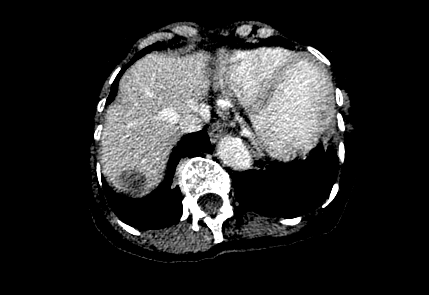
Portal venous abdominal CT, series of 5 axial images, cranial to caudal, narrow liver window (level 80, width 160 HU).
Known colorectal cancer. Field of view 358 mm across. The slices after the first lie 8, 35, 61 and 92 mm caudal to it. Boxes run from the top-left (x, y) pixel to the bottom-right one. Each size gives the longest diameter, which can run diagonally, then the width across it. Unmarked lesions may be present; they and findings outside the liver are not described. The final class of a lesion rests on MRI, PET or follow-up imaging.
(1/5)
Two marked liver lesions are seen on this slice. (1) Heterogeneous focal lesion, 28 x 24 mm, in the right hepatic lobe, subcapsular, within (114, 168) to (146, 196). (2) 20 x 10 mm hypoattenuating focal lesion in the left lobe, with the slice passing through its superior margin, within (203, 56) to (214, 79). Lesion 1 measures mostly 40 to 70 HU, relative to about 100 HU in the background liver. Both proved to be malignant.
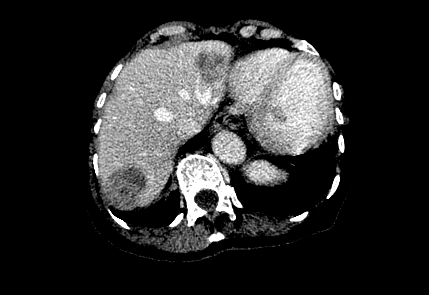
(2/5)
Two focal liver lesions are marked on this slice. (1) 37 x 33 mm rounded hypoattenuating mass in the right liver lobe, within (104, 168) to (147, 208). (2) 29 x 27 mm hypoattenuating lesion in the left liver lobe, within (195, 48) to (226, 82). Lesion 1 has about 40 HU lower attenuation than the background liver (60 versus 100 HU). Both proved malignant.
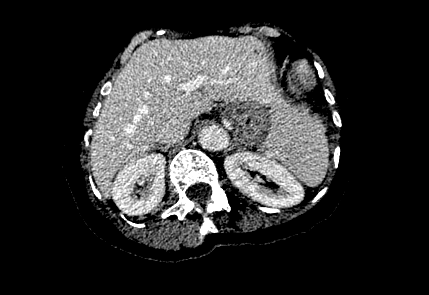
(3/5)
There is a hypoattenuating lesion in the left lobe, measuring about 7 x 5 mm. It is too small to characterize on this CT alone. Location on the image: (253, 48) to (259, 56). On further imaging or long-term follow-up, it proved benign.
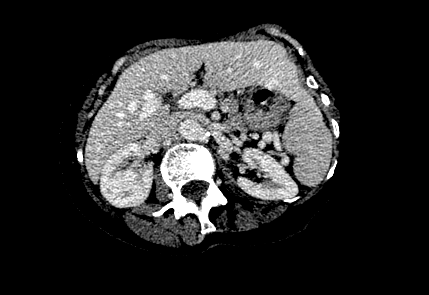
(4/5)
No liver lesion is outlined on this slice.
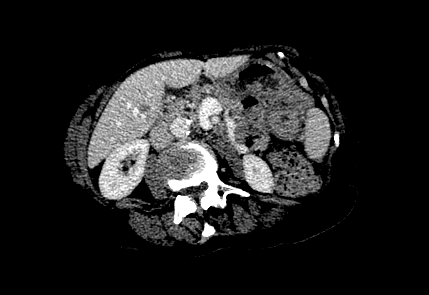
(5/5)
Rounded hypoattenuating lesion in the liver, about 10 x 9 mm. It measures about 70 HU relative to about 105 HU in the background liver. Location on the image: (138, 102) to (150, 112). It was classed as malignant.
Impression: The scan shows four marked liver lesions in both lobes. Over all its slices, the largest spans 37 mm transverse, 38 mm anteroposterior and 30 mm craniocaudal, volume about 15 mL. The combined volume of the marked lesions is about 24 mL.
Outcome: Of these, three were classed as malignant and one as benign.